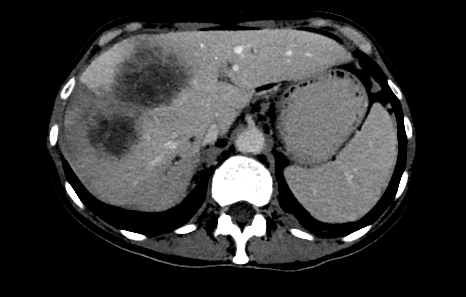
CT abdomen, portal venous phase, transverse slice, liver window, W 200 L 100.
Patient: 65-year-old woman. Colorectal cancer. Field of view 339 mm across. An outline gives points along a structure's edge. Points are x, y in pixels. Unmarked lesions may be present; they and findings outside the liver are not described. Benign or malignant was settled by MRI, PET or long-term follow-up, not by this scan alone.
Findings: A heterogeneous mass lesion is seen mostly in the right hepatic lobe; it measures about 99 x 65 mm on this slice. Its attenuation varies from about 35 to 75 HU, relative to about 100 HU in the background liver. Its edge follows 139,38 145,39 160,51 175,55 189,69 186,83 168,103 140,105 135,109 135,129 139,139 122,154 102,154 82,148 75,142 70,128 74,94 77,88 101,88 107,91 112,85 117,64 130,53.
Summary: Heterogeneous mass lesion mostly in the right hepatic lobe, 99 mm on this slice.
Outcome: Malignant.